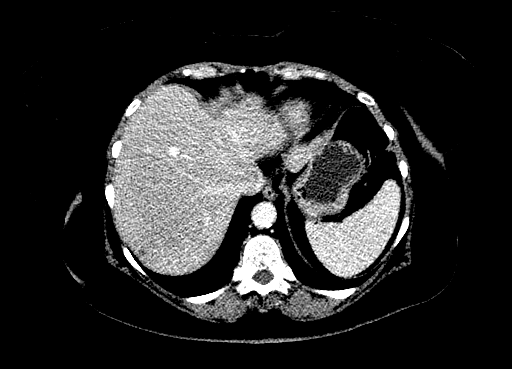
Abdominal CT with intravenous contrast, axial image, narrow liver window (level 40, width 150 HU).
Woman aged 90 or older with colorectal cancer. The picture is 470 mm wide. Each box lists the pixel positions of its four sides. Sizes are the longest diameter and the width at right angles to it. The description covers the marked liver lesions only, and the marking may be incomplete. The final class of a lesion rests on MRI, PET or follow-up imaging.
Oval hypoattenuating focal lesion in the right liver lobe, posteriorly, subcapsular, about 11 x 7 mm. Its attenuation is about 30 HU; the background liver is about 60 HU. Its bounding box is left=138, top=248, right=145, bottom=258. It was classed as benign on MRI, PET or follow-up.